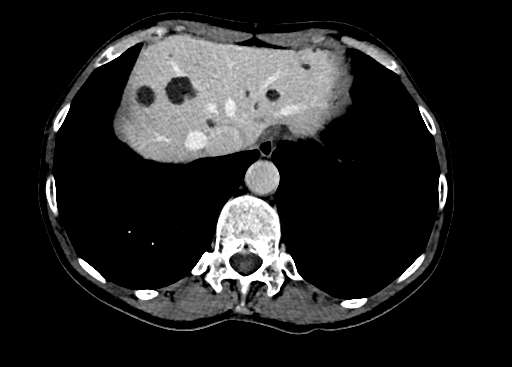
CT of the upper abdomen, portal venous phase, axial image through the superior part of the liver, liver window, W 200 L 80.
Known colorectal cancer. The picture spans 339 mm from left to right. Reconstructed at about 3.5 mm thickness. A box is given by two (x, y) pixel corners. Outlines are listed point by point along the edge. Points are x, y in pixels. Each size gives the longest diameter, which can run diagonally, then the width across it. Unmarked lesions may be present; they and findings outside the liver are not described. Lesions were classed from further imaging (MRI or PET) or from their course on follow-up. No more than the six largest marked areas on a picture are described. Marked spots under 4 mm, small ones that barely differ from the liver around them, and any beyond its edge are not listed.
- Findings: This slice shows at least eight marked liver lesions. (1) Rounded markedly hypoattenuating focal lesion, 1.8 x 1.7 cm, in the liver, outline (183, 77) (188, 78) (191, 87) (193, 88) (194, 95) (190, 98) (187, 96) (183, 103) (173, 103) (168, 96) (167, 85) (172, 79). (2) Round markedly hypoattenuating focal lesion, 1.4 x 1.3 cm, about 10 HU, in the liver, outline (144, 85) (153, 89) (155, 93) (154, 103) (150, 106) (140, 105) (136, 98) (137, 90). (3) 1.0 x 0.8 cm rounded markedly hypoattenuating focal lesion in the left lobe, about 10 HU, outline (270, 89) (275, 89) (280, 94) (280, 98) (273, 101) (268, 100) (266, 93) (267, 90). (4) 0.7 cm hypoattenuating lesion in the left liver lobe, within (301, 62)-(311, 70). (5) Hypoattenuating lesion, 0.8 x 0.6 cm, in the liver, within (206, 119)-(215, 128). (6) Hypoattenuating lesion, 0.5 cm, in the left liver lobe, outline (247, 90) (251, 91) (249, 96) (245, 96) (245, 91). Lesions 4, 5 and 6 are too small to characterize.
- Appearance: Lesion 1's attenuation is about 10 HU; the background liver is about 115 HU. It is well circumscribed.
- Impression: Multiple liver lesions, up to 1.8 cm here. All are hypoattenuating to the liver.
- Outcome: MRI, PET or follow-up imaging showed all of them to be benign.